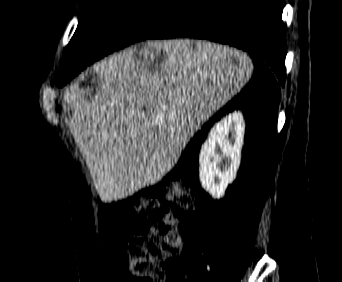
Liver CT with intravenous contrast, portal venous phase, sagittal reconstruction, narrow liver window (level 100, width 160 HU).
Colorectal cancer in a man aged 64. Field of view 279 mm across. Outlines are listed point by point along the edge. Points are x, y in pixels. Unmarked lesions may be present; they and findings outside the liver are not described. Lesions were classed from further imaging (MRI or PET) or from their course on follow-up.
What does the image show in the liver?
This plane shows four marked liver lesions. (1) Rounded hypoattenuating lesion, 28 x 26 mm, in the right liver lobe, outline (140, 44) (142, 44) (143, 47) (156, 47) (157, 49) (164, 49) (166, 51) (166, 58) (165, 60) (162, 61) (161, 68) (137, 67) (140, 65) (135, 63) (134, 49) (135, 47) (139, 47). (2) 26 x 18 mm heterogeneous lesion in the right hepatic lobe, mostly 50 to 80 HU, outline (91, 69) (96, 71) (97, 75) (99, 76) (99, 87) (98, 92) (95, 92) (94, 95) (92, 96) (93, 99) (86, 99) (84, 93) (79, 91) (80, 89) (78, 84) (80, 78) (82, 76) (85, 76) (86, 73). (3) 9 x 6 mm hypoattenuating focal lesion in the right hepatic lobe, outline (233, 54) (236, 54) (238, 56) (239, 59) (238, 63) (234, 63) (234, 61) (231, 60). (4) Hypoattenuating lesion, 6 mm, in the right hepatic lobe, outline (191, 42) (195, 42) (196, 44) (195, 48) (191, 46). Lesions 3 and 4 are too small to characterize.
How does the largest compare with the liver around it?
Lesion 1 has about 20 HU lower attenuation than the background liver (85 versus 105 HU).
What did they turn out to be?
On further imaging or long-term follow-up, all of them proved benign.